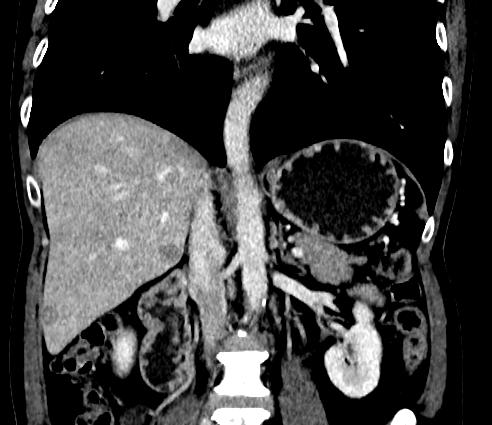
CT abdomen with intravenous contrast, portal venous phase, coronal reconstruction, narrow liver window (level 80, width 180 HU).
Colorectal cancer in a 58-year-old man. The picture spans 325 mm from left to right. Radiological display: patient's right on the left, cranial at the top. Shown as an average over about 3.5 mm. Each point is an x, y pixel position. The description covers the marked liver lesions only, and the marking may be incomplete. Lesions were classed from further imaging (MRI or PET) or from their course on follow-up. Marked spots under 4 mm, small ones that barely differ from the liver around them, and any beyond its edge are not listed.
This plane shows at least two marked liver lesions. (1) Hypoattenuating lesion, 17 by 14 mm, in the right liver lobe, subcapsular, at (170, 252). (2) Ovoid hypoattenuating lesion, 14 by 11 mm, about 85 HU, in the right lobe, at (50, 314). Lesion 1 measures about 80 HU relative to about 105 HU in the background liver. Both proved to be malignant.